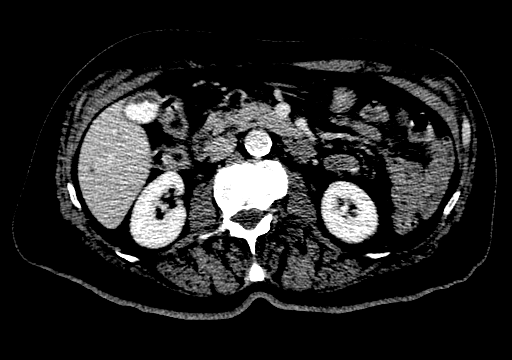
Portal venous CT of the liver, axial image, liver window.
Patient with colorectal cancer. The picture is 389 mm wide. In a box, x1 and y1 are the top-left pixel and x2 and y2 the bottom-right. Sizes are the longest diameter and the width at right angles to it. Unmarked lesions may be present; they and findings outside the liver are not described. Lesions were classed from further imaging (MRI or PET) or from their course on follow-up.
Hypoattenuating lesion in the right hepatic lobe, about 3 mm. This is a slice through the superior margin of the lesion. Location on the image: x1=90 y1=169 x2=93 y2=171. It proved to be benign.